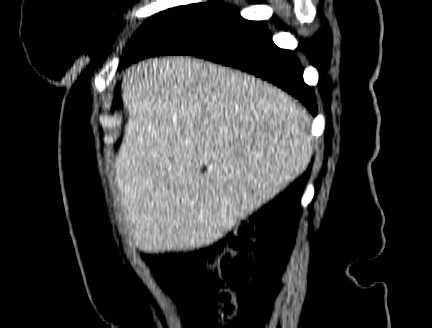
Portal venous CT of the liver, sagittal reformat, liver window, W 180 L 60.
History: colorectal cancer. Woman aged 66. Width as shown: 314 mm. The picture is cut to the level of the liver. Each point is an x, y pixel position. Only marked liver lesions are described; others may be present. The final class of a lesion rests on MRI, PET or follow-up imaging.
FINDINGS: Hypoattenuating lesion in the right liver lobe, about 7 mm. It is under 1 cm, too small to characterize on CT. Position: (204, 167).
Impression: Hypoattenuating lesion in the right liver lobe, 7 mm on this plane.
Outcome: MRI, PET or follow-up imaging showed it to be benign.